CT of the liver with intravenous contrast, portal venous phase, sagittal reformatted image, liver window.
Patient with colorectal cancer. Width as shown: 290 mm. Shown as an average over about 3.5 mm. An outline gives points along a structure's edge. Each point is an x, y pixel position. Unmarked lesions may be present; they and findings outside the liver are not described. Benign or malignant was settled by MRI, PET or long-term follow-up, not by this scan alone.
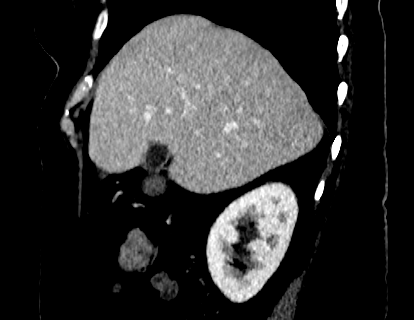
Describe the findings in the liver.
No focal liver lesion is marked on this plane. The liver measures about 110 HU.